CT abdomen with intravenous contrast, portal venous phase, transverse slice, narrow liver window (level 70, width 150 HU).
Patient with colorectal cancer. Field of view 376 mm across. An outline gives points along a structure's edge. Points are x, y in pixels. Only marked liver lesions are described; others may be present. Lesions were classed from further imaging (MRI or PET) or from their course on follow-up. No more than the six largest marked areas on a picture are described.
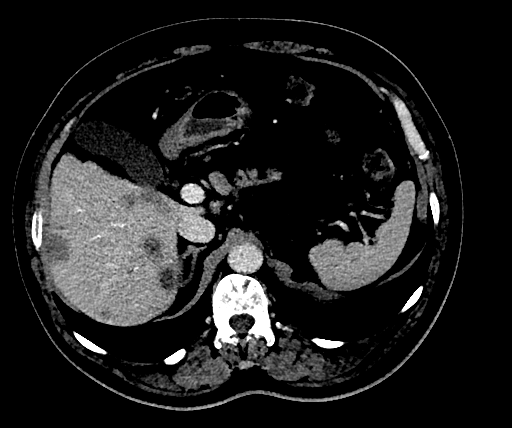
Description: This slice shows four marked liver lesions. (1) 37 x 20 mm irregular hypoattenuating lesion mainly in the right lobe, outline 148,188 152,189 156,193 156,195 165,202 168,211 164,213 159,212 152,202 146,202 141,196 136,205 132,208 124,208 120,205 120,198 123,194 134,192 140,197 142,190. (2) Hypoattenuating focal lesion, 21 x 16 mm, in the right liver lobe, outline 53,234 60,236 68,243 69,250 66,259 58,259 55,261 51,259 48,250 48,242. (3) Ovoid hypoattenuating focal lesion, 22 x 14 mm, in the right liver lobe, outline 149,234 157,237 163,245 161,248 161,251 164,254 163,260 151,261 146,256 146,253 143,249 143,240 144,237. (4) Oval hypoattenuating lesion, 20 x 14 mm, in the right liver lobe, posteriorly, outline 172,264 174,265 177,272 176,286 172,290 166,290 160,284 160,274 165,266. Lesion 1 has about 25 HU lower attenuation than the background liver (60 versus 85 HU).
IMPRESSION: Four liver lesions, the largest 37 mm on this slice. All are hypoattenuating to the liver.
Outcome: All of them were classed as malignant on MRI, PET or follow-up.